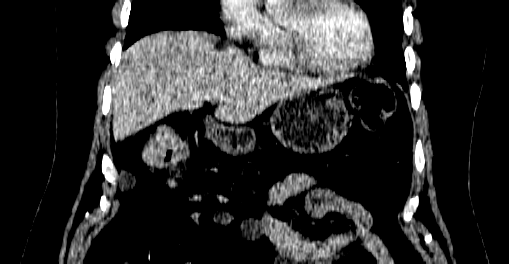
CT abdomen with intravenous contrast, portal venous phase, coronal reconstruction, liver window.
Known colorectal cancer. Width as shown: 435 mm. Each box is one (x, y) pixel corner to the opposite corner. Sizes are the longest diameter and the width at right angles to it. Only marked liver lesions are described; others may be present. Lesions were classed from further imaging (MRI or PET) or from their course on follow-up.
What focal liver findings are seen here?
A markedly hypoattenuating lesion is seen in the liver; it measures about 11 by 10 mm on this plane.
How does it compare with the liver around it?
It has about 75 HU lower attenuation than the background liver (-5 versus 70 HU). Its margin is well defined.
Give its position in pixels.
It lies within (215, 40) to (226, 50).
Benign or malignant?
It was classed as benign on MRI, PET or follow-up.